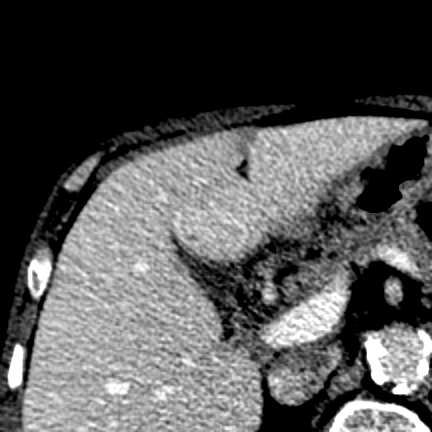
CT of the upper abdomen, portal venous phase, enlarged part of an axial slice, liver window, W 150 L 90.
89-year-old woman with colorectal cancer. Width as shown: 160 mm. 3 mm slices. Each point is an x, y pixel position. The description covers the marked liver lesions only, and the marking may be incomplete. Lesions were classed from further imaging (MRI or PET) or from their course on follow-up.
This slice shows a hypoattenuating lesion of about 0.4 cm in the liver. It is too small to characterize on this CT alone. It lies at (192, 238). On further imaging or long-term follow-up, it proved benign.